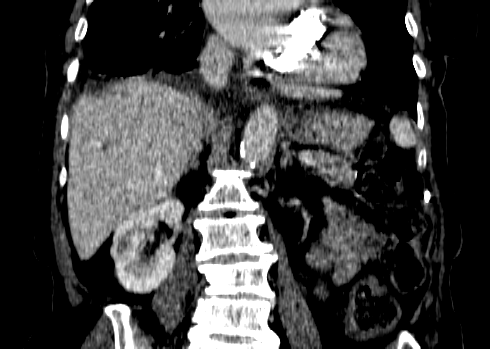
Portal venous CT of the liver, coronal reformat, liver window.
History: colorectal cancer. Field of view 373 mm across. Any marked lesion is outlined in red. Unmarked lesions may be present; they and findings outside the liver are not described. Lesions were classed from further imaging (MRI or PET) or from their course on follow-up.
No liver lesion is outlined on this plane.